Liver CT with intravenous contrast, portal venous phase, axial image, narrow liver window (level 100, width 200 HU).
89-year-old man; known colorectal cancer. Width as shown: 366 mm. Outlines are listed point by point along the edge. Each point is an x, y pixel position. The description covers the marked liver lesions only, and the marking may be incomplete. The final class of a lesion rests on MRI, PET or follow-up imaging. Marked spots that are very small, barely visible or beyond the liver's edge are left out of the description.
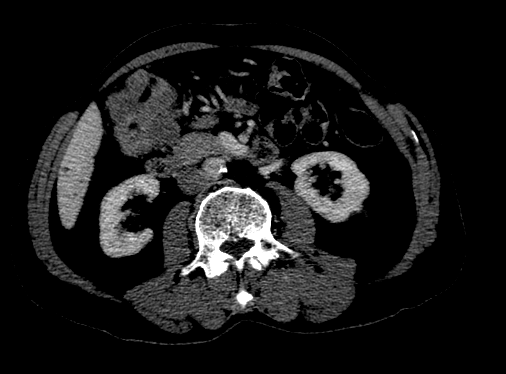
FINDINGS: A hypoattenuating focal lesion is seen in the right hepatic lobe, in its inferior part; it measures about 5 mm on this slice. It is too small to characterize. Its outline runs through (63, 167) (67, 167) (68, 170) (64, 171) (62, 169).
IMPRESSION: Hypoattenuating focal lesion in the right hepatic lobe, 5 mm on this slice.
Outcome: It was classed as benign on MRI, PET or follow-up.